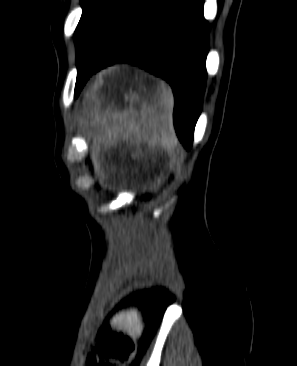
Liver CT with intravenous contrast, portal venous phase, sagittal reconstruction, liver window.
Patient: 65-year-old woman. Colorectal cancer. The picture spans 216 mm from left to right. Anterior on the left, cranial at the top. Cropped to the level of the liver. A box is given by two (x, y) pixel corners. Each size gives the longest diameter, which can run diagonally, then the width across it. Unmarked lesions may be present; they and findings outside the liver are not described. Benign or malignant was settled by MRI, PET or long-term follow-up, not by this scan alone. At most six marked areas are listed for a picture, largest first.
This plane shows two marked areas that are joined on neighboring planes. (1) 73 x 48 mm heterogeneous mass in the right lobe, within (90, 132)-(173, 197). (2) Hypoattenuating lesion, 46 x 32 mm, in the right liver lobe, subcapsular, within (101, 66)-(162, 109). Part 1 measures mostly 30 to 55 HU, relative to about 75 HU in the background liver. The lesion was classed as malignant.